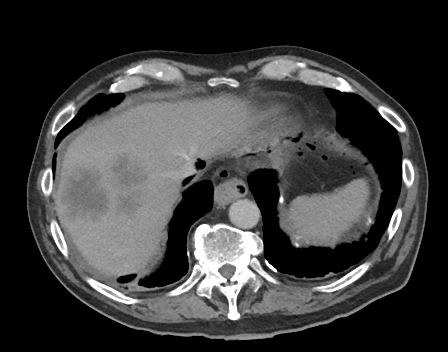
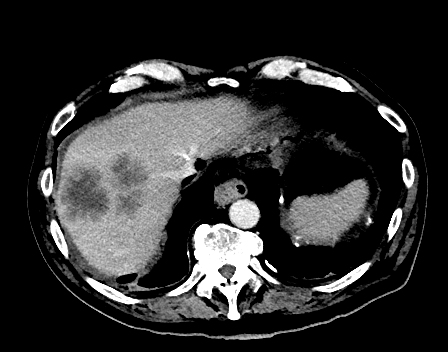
CT of the upper abdomen, portal venous phase, axial image, soft-tissue window, then liver window.
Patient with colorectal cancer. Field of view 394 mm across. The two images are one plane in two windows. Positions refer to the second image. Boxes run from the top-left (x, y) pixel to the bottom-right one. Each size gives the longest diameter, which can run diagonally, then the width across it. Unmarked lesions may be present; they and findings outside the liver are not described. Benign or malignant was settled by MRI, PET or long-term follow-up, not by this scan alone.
This slice shows two marked areas that are joined on neighboring slices. (1) 5.2 x 4.6 cm heterogeneous mass in the right liver lobe, within (61, 166) to (111, 221). (2) 5.8 x 3.4 cm hypoattenuating lesion in the right liver lobe, within (110, 153) to (147, 217). Part 1 measures mostly 20 to 45 HU, relative to about 70 HU in the background liver. Its attenuation is lowest at the center. On further imaging or long-term follow-up, the lesion proved malignant.